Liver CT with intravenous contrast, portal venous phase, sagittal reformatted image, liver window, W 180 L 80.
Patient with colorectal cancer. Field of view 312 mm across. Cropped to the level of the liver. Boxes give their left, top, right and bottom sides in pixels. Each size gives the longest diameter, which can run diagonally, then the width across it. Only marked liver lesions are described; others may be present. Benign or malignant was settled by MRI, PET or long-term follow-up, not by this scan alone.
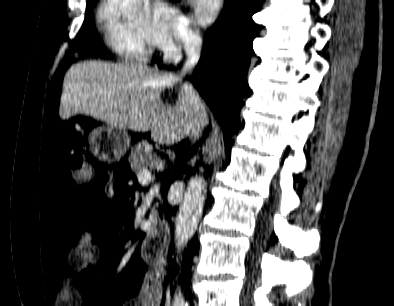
Findings: An oval markedly hypoattenuating lesion is seen in the left hepatic lobe; it measures about 19 by 13 mm on this plane. It measures about 5 HU relative to about 90 HU in the background liver. It is well circumscribed. Location on the image: left=160, top=83, right=178, bottom=103.
Conclusion: Oval markedly hypoattenuating lesion of 19 mm in the left hepatic lobe.
Outcome: It was classed as benign on MRI, PET or follow-up.